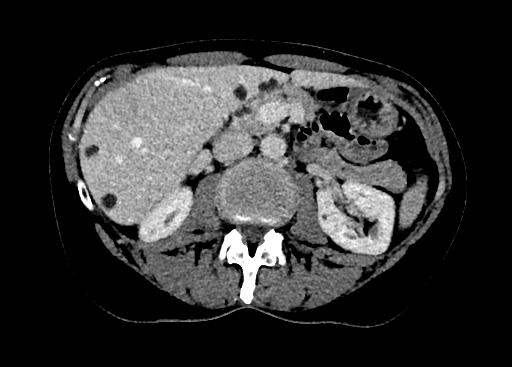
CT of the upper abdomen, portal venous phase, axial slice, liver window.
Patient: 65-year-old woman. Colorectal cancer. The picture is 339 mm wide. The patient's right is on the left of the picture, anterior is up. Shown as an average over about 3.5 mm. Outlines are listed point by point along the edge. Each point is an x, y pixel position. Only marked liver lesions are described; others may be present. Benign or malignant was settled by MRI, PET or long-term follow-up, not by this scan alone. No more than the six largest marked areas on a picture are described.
Description: This slice shows four marked liver lesions. (1) Oval markedly hypoattenuating lesion, 1.5 x 0.9 cm, in the liver, outline (271, 78) (277, 81) (279, 85) (276, 88) (270, 91) (259, 91) (257, 89) (261, 81). (2) 0.9 cm hypoattenuating lesion in the liver, outline (239, 85) (242, 85) (247, 91) (246, 96) (241, 99) (237, 98) (235, 94) (235, 90). (3) 0.9 cm hypoattenuating lesion in the right lobe, posteriorly, outline (107, 194) (112, 194) (115, 198) (114, 203) (110, 206) (105, 206) (103, 202) (103, 199). (4) 0.8 x 0.6 cm hypoattenuating focal lesion in the right liver lobe, outline (91, 147) (95, 147) (96, 152) (91, 156) (88, 156) (86, 152) (87, 148). Lesion 4 is too small to characterize. Lesion 1's attenuation is about 15 HU; the background liver is about 110 HU. It is well circumscribed.
Summary: Four liver lesions, the largest 1.5 cm on this slice. All are hypoattenuating to the liver.
Outcome: All of them were classed as benign on MRI, PET or follow-up.